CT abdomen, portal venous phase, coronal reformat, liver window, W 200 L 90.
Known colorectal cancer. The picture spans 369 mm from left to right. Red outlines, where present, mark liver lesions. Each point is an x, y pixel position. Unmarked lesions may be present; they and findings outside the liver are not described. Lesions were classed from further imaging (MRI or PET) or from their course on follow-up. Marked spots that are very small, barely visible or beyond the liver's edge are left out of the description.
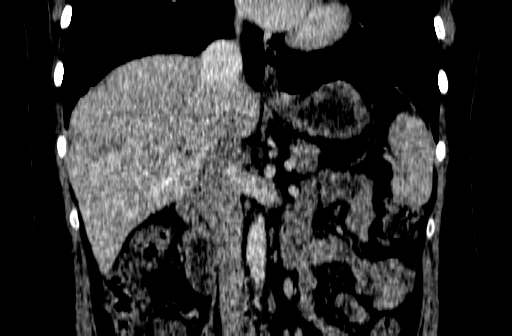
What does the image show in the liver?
No focal liver lesion is marked on this plane. The liver measures about 100 HU.